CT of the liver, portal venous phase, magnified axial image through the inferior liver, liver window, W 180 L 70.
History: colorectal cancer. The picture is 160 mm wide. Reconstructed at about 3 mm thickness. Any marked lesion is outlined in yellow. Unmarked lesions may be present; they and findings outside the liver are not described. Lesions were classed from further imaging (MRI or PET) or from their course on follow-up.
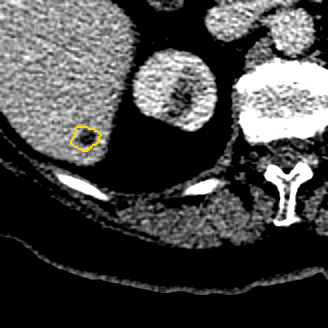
Liver: Hypoattenuating lesion in the right hepatic lobe, in its inferior part, posteriorly, about 14 by 10 mm. It measures about 5 HU relative to about 85 HU in the background liver. Its margin is well defined.
Conclusion: Hypoattenuating lesion in the right hepatic lobe, 14 mm on this slice.
Result of further work-up: Benign.